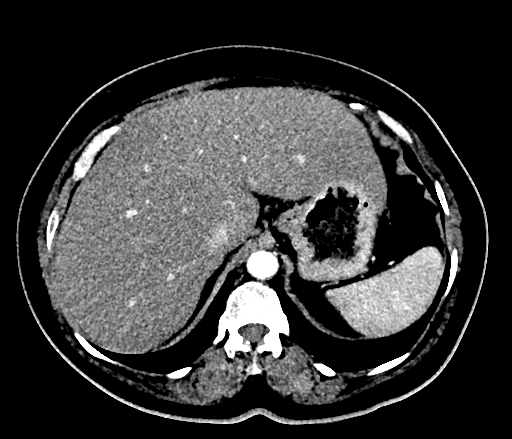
Abdominal CT with intravenous contrast, 5 axial slices from superior to inferior, liver window.
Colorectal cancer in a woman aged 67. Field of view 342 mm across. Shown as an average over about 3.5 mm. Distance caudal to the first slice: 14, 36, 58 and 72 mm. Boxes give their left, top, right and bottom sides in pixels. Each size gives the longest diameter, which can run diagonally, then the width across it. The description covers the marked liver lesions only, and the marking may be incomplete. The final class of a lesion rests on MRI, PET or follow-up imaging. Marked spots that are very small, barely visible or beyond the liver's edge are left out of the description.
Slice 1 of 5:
No focal liver lesion is marked on this slice. The liver measures about 45 HU.
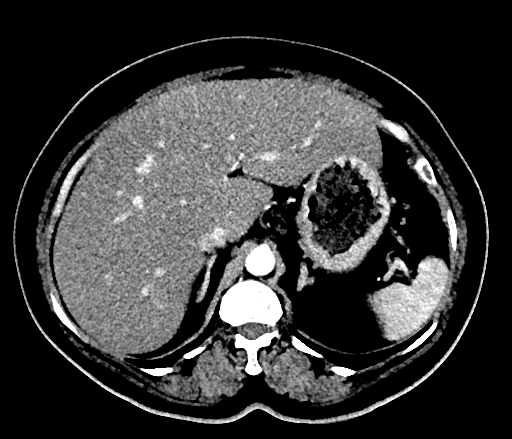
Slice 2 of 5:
No focal lesion was marked in the liver shown. The liver measures about 45 HU.
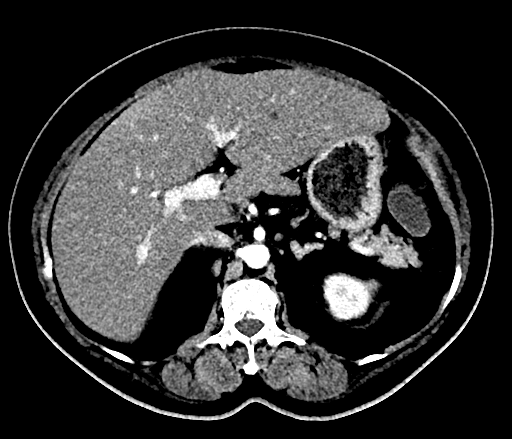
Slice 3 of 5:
There is a hypoattenuating lesion in the left liver lobe, measuring about 0.5 cm. It is too small to characterize on this CT alone. Its bounding box is left=271, top=113, right=276, bottom=118.
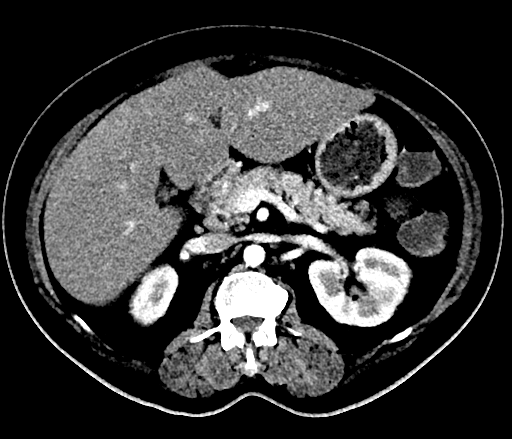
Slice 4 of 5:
No liver lesion is outlined on this slice. Liver attenuation is about 45 HU.
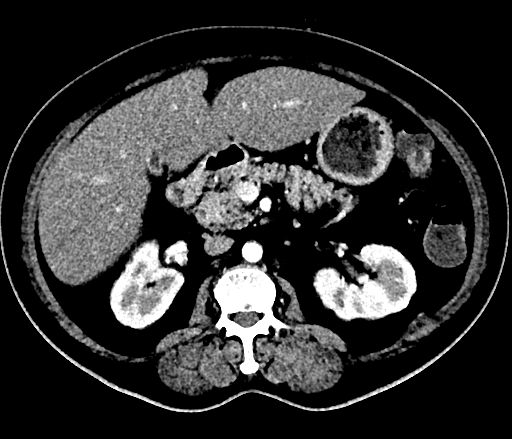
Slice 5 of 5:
No liver lesion is outlined on this slice. The liver measures about 45 HU.
Conclusion: One marked liver lesion is seen on these slices in the left lobe.
Outcome: MRI, PET or follow-up imaging showed it to be benign.